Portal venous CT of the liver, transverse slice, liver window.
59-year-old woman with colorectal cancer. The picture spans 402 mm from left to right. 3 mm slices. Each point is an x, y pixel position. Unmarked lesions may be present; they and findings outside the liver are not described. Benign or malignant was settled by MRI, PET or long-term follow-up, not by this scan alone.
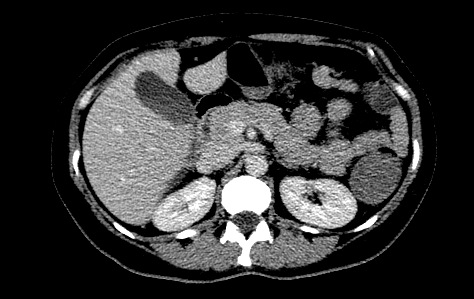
- Findings: No focal lesion was marked in the liver shown.